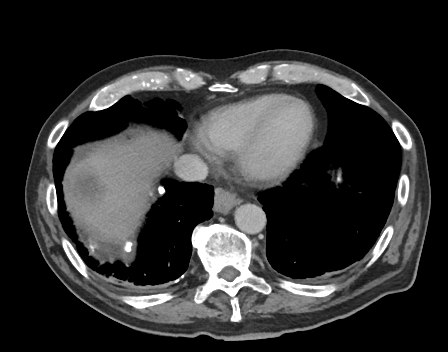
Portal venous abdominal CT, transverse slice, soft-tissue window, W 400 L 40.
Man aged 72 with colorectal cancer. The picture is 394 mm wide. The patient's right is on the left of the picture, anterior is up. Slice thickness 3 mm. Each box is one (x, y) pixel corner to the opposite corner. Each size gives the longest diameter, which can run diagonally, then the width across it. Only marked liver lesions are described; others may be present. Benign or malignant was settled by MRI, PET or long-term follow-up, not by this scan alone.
Findings: This slice shows a heterogeneous lesion of about 34 x 31 mm in the right liver lobe, near the dome. This slice passes through the superior margin of the lesion. Its attenuation varies from about 25 to 45 HU, relative to about 65 HU in the background liver. It lies within (71, 167) to (108, 203).
Summary: Heterogeneous lesion in the right liver lobe, 34 mm on this slice.
Outcome: On further imaging or long-term follow-up, it proved malignant.